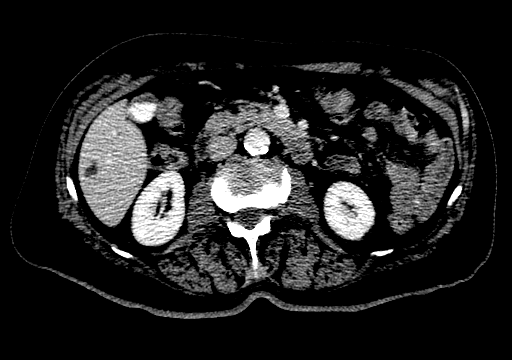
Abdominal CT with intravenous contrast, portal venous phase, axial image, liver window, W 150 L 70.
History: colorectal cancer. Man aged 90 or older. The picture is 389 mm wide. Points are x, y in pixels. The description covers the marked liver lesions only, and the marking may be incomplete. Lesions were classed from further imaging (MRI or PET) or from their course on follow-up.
Description: An oval hypoattenuating lesion is seen in the right lobe; it measures about 1.3 x 0.8 cm on this slice. It has about 65 HU lower attenuation than the background liver (30 versus 95 HU). Its margin is well defined. It lies at (93, 169).
IMPRESSION: Oval hypoattenuating lesion of 1.3 cm in the right lobe.
Outcome: Benign lesion.